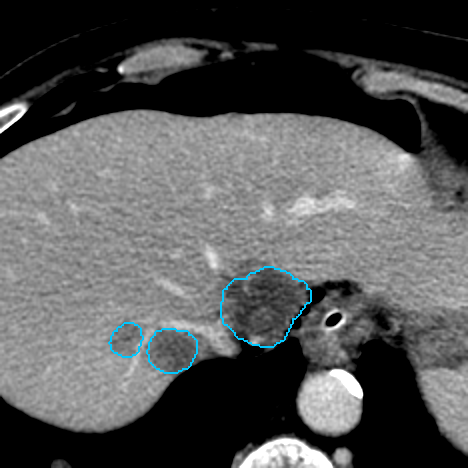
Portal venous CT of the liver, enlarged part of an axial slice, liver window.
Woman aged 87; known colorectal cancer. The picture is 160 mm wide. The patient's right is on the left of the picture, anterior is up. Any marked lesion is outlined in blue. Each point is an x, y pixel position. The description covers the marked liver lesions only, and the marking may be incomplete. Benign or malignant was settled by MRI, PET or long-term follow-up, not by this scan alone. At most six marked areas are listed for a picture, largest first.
Description: Three marked liver lesions are seen on this slice. (1) 32 x 26 mm hypoattenuating mass in the liver, subcapsular, at (260, 309). (2) Round hypoattenuating focal lesion, 16 x 14 mm, in the liver, subcapsular, at (170, 351). (3) Round hypoattenuating lesion, 12 x 10 mm, in the right hepatic lobe, at (126, 341). Lesion 1's attenuation is about 35 HU; the background liver is about 90 HU.
Impression: Multiple liver lesions, up to 32 mm here. All are hypoattenuating to the liver.
Final class: All of them proved malignant.